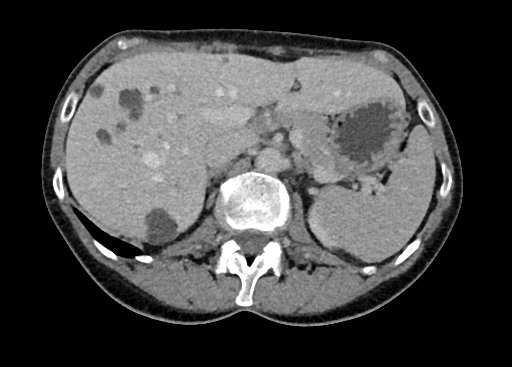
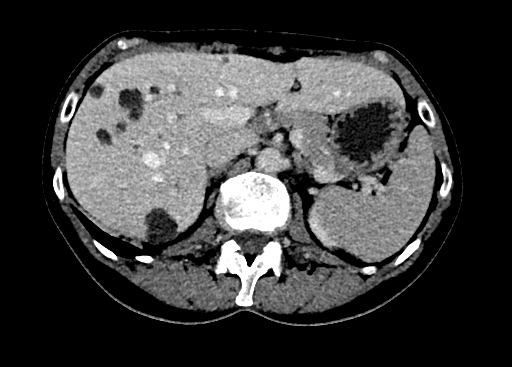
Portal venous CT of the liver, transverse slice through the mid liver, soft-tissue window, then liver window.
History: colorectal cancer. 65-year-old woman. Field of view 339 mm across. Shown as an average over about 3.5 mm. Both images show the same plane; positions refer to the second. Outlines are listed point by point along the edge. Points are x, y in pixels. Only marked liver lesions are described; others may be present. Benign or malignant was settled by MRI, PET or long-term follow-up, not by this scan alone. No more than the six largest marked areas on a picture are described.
{"findings": "This slice shows seven marked areas in the liver. Some of them are parts of one outlined lesion. (1) Rounded markedly hypoattenuating focal lesion, 21 x 21 mm, in the right liver lobe, posteriorly, outline 154,207 161,207 167,210 177,223 176,228 172,232 160,239 151,238 146,234 144,223 145,216. (2) Ovoid hypoattenuating lesion, 24 x 16 mm, about 20 HU, in the right liver lobe, outline 129,87 136,87 144,97 144,109 142,116 138,121 132,121 128,117 127,112 123,109 118,100 119,92. (3) 12 x 9 mm oval hypoattenuating lesion in the right hepatic lobe, about 20 HU, outline 100,130 106,131 112,137 112,142 109,145 100,144 97,136 97,133. (4) Ovoid markedly hypoattenuating lesion, 12 x 9 mm, about 15 HU, in the right liver lobe, anteriorly, subcapsular, outline 99,84 104,84 105,89 101,98 97,99 92,96 91,89 94,85. (5) Hypoattenuating lesion, 9 mm, in the right lobe, outline 119,122 125,122 126,124 126,130 124,133 116,133 115,126. (6) Hypoattenuating lesion, 7 mm, in the liver, outline 154,85 159,88 159,93 150,93 150,87. Area 6 is too small to characterize on this CT alone.", "appearance": "Area 1 has about 100 HU lower attenuation than the background liver (10 versus 110 HU). It is well circumscribed.", "impression": "Multiple liver lesions in both lobes, up to 24 mm here. All are hypoattenuating to the liver.", "outcome": "All of them proved benign."}